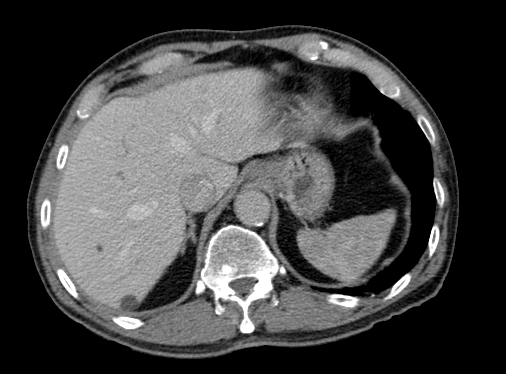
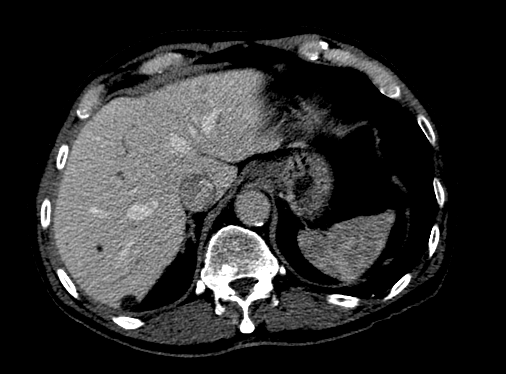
Abdominal CT, portal venous phase, transverse slice, shown in an abdominal window and a narrow liver window.
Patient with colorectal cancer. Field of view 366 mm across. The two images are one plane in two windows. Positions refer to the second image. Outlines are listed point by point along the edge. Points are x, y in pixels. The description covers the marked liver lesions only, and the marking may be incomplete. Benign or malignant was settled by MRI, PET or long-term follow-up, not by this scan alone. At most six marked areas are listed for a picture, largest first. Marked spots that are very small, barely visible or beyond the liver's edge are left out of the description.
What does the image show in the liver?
This slice shows at least two marked liver lesions. (1) 1.4 x 1.1 cm ovoid markedly hypoattenuating focal lesion in the right hepatic lobe, posteriorly, subcapsular, outline (129, 295) (133, 295) (138, 302) (135, 309) (127, 314) (121, 310) (121, 304). (2) 0.7 cm hypoattenuating focal lesion in the right lobe, posteriorly, outline (98, 243) (101, 243) (104, 247) (101, 252) (99, 252) (95, 248) (96, 244). Lesion 2 is under 1 cm, too small to characterize on CT.
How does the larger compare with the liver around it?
Lesion 1's attenuation is about 10 HU; the background liver is about 105 HU.
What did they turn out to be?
Both proved benign.